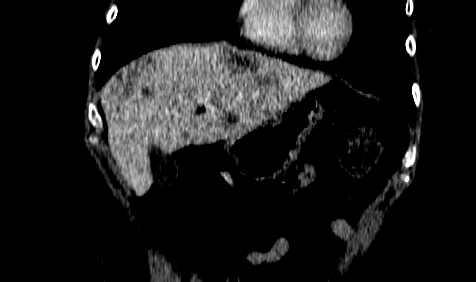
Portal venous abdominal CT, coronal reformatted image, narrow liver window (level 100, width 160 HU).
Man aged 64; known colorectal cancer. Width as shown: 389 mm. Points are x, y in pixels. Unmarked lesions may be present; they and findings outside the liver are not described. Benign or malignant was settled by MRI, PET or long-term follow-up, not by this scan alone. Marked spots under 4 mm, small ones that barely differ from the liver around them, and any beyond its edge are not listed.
{"findings": "This plane shows at least five marked areas in the liver. Areas 1 and 3 join outside this plane. (1) Oval hypoattenuating lesion, 36 x 25 mm, in the left hepatic lobe, at (240, 61). (2) Lobulated or irregular hypoattenuating lesion, 48 x 21 mm, mainly in the right lobe, at (126, 80). (3) Ovoid hypoattenuating lesion, 20 x 15 mm, in the left hepatic lobe, at (264, 81). (4) Hypoattenuating lesion, 16 x 13 mm, in the left liver lobe, at (232, 119). (5) Hypoattenuating focal lesion, 11 x 10 mm, in the liver, at (148, 91).", "appearance": "Area 1's attenuation is about 65 HU; the background liver is about 100 HU.", "impression": "Multiple liver lesions, up to 48 mm here. All are hypoattenuating to the liver.", "outcome": "On further imaging or long-term follow-up, all of them proved benign."}